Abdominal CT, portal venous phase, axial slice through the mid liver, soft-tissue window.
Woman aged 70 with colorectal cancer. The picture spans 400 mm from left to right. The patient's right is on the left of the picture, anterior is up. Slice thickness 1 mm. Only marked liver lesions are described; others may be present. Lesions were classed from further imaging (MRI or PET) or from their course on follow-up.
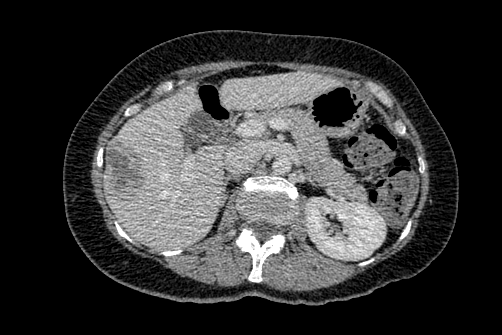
A heterogeneous mass lesion is seen in the right lobe; it measures about 48 x 30 mm on this slice. It measures mostly 35 to 80 HU, relative to about 105 HU in the background liver. MRI, PET or follow-up imaging showed it to be malignant.